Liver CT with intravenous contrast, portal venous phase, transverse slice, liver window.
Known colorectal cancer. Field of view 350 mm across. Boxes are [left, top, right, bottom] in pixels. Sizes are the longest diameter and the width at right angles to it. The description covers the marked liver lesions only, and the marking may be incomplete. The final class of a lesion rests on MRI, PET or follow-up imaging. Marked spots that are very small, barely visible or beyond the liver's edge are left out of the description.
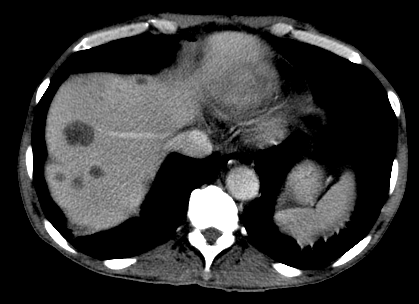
Findings: At least six marked liver lesions are seen on this slice. (1) Hypoattenuating lesion, 28 by 23 mm, in the right lobe, within [62, 121, 94, 147]. (2) 12 by 10 mm hypoattenuating lesion in the right liver lobe, about 40 HU, within [90, 167, 104, 178]. (3) Ovoid hypoattenuating lesion, 11 by 8 mm, about 45 HU, in the liver, within [136, 77, 147, 85]. (4) 9 mm hypoattenuating lesion in the right liver lobe, within [73, 178, 82, 187]. (5) 6 mm hypoattenuating lesion in the right liver lobe, within [57, 174, 63, 180]. (6) 6 mm hypoattenuating focal lesion in the right hepatic lobe, subcapsular, with the slice passing through its superior margin, within [145, 180, 150, 186]. Lesion 5 is too small to characterize on this CT alone. Lesion 1 has about 55 HU lower attenuation than the background liver (35 versus 90 HU).
Conclusion: Multiple liver lesions, up to 28 mm here. All are hypoattenuating to the liver.
Outcome: On further imaging or long-term follow-up, all of them proved malignant.